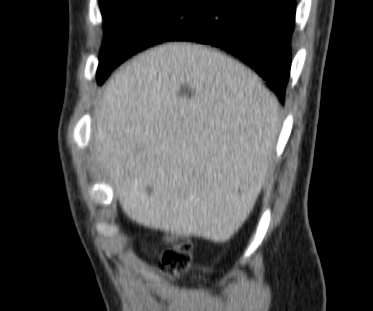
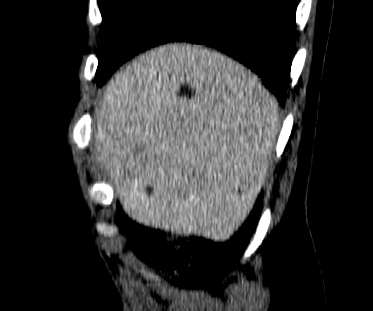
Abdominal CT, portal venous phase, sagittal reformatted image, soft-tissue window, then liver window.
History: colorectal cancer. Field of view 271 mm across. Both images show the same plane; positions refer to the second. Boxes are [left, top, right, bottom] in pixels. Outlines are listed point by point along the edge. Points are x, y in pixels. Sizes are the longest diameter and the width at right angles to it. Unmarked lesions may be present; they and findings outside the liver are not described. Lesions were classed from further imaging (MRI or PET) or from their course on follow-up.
This plane shows three marked liver lesions. (1) Hypoattenuating lesion, 1.4 x 1.2 cm, in the right lobe, outline 184,80 190,80 192,87 195,88 195,93 191,96 191,98 186,98 185,95 179,95 179,88. (2) 0.8 x 0.5 cm hypoattenuating focal lesion in the right hepatic lobe, in its inferior part, within [146, 184, 153, 194]. (3) Hypoattenuating lesion, 0.6 x 0.4 cm, in the right lobe, inferiorly, posteriorly, outline 238,187 241,187 241,189 243,190 243,192 241,192 240,194 238,192. Lesions 2 and 3 are too small to characterize on this CT alone. Lesion 1 has about 75 HU lower attenuation than the background liver (25 versus 100 HU). It is well defined. MRI, PET or follow-up imaging showed all of them to be benign.